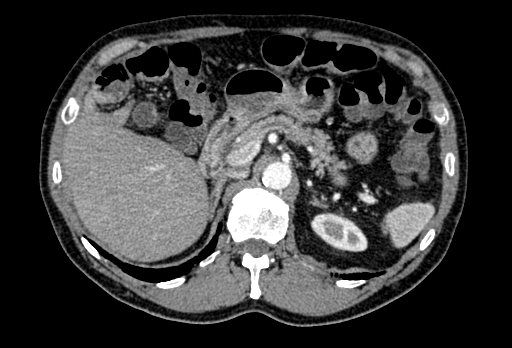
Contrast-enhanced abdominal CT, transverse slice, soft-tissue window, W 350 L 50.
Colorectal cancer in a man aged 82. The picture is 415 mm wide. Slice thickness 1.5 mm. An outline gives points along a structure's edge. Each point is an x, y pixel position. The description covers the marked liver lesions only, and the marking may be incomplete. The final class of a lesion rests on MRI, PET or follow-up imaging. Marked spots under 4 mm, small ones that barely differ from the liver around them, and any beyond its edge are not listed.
Findings: No liver lesion was outlined on this slice.